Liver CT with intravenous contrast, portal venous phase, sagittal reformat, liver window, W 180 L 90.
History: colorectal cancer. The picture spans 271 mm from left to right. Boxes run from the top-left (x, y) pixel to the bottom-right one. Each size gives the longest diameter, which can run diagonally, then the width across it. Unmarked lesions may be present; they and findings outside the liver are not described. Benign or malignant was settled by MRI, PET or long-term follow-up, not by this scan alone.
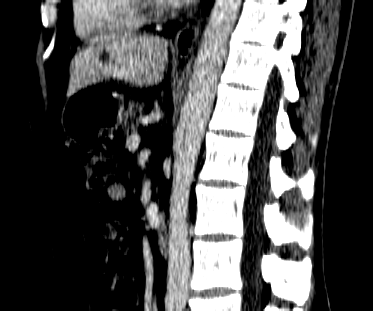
FINDINGS: This plane shows a hypoattenuating lesion of about 1.0 x 0.9 cm in the left liver lobe. Location on the image: (98, 50) to (109, 62).
Summary: Hypoattenuating lesion of 1.0 cm in the left liver lobe.
Outcome: It was classed as benign on MRI, PET or follow-up.